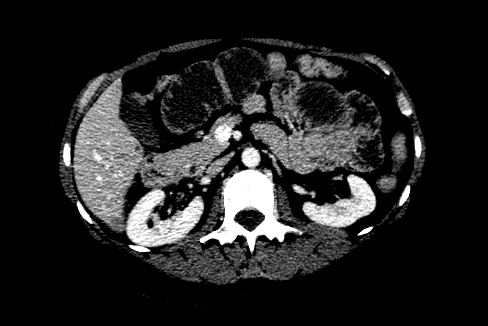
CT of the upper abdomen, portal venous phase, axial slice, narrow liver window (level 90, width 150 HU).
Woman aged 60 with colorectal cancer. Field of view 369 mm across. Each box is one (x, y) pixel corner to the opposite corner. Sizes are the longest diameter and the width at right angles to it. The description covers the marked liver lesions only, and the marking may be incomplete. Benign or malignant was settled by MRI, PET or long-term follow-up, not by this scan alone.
Hypoattenuating lesion in the right liver lobe, in its inferior part, about 5 mm. It is too small to characterize. Location on the image: (134, 146) to (140, 150). It was classed as benign on MRI, PET or follow-up.